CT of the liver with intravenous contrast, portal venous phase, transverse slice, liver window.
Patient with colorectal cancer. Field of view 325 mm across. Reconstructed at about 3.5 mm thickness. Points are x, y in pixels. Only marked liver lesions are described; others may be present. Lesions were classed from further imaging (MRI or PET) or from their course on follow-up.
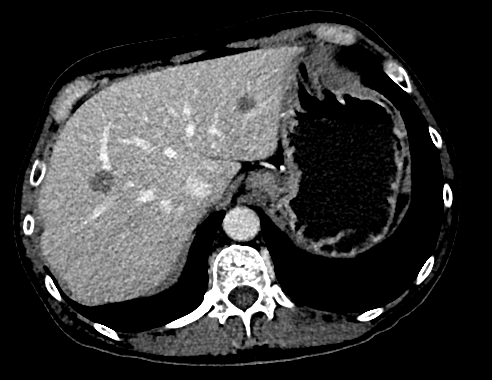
- Findings: Two focal liver lesions are marked on this slice. (1) 18 x 16 mm rounded hypoattenuating lesion in the right lobe, at (102, 181). (2) 14 x 13 mm hypoattenuating lesion in the left lobe, about 60 HU, at (244, 103).
- Appearance: Lesion 1 measures about 60 HU relative to about 100 HU in the background liver.
- Impression: Two liver lesions, one in each lobe, the larger 18 mm on this slice.
- Outcome: MRI, PET or follow-up imaging showed both to be malignant.